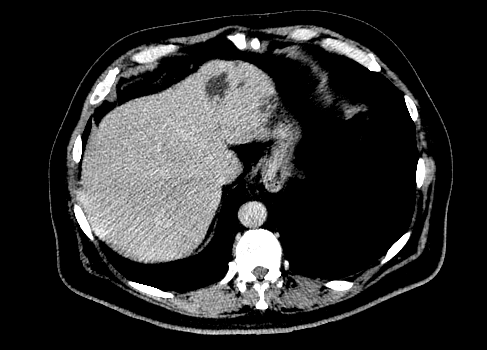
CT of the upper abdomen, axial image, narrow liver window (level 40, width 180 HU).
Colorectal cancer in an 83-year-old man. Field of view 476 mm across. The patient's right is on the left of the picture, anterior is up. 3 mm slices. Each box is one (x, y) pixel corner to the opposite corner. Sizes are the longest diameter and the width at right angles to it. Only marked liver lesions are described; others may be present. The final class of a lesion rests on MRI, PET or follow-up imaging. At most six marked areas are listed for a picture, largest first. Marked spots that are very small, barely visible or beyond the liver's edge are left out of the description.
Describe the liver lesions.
At least four marked liver lesions are seen on this slice. (1) 3.1 x 2.5 cm markedly hypoattenuating focal lesion in the liver, within (204, 71) to (230, 99). (2) Round markedly hypoattenuating lesion, 1.0 x 0.9 cm, about 20 HU, in the left hepatic lobe, with the slice passing through its inferior margin, within (257, 103) to (266, 113). (3) 1.1 x 0.6 cm hypoattenuating lesion in the left hepatic lobe, within (236, 80) to (244, 89). (4) 0.8 x 0.5 cm hypoattenuating focal lesion in the left hepatic lobe, subcapsular, within (234, 60) to (238, 67). Lesion 4 is under 1 cm, too small to characterize on CT.
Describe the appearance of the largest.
Lesion 1's attenuation is about 5 HU; the background liver is about 70 HU. It is well circumscribed.
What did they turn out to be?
All of them proved benign.